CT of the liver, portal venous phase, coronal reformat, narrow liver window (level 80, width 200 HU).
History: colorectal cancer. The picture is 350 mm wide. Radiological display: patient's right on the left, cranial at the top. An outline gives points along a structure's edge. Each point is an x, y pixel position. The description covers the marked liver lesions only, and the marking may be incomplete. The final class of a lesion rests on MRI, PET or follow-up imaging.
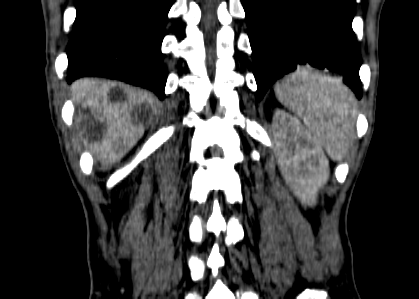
- Findings: This plane shows three marked liver lesions. (1) 33 x 24 mm oval hypoattenuating mass in the right liver lobe, outline (85, 105) (89, 105) (89, 107) (94, 112) (96, 112) (96, 114) (99, 117) (101, 117) (102, 120) (106, 120) (107, 131) (104, 134) (104, 138) (102, 140) (86, 140) (84, 134) (81, 133) (80, 131) (79, 120) (82, 108) (84, 108). (2) 21 x 21 mm hypoattenuating focal lesion in the right lobe, about 35 HU, outline (142, 100) (145, 100) (146, 103) (149, 103) (154, 112) (153, 119) (147, 124) (147, 126) (138, 126) (137, 123) (134, 123) (130, 119) (130, 110) (132, 105) (135, 105) (136, 103) (141, 103). (3) Hypoattenuating lesion, 16 x 15 mm, about 25 HU, in the right liver lobe, outline (114, 84) (120, 84) (122, 88) (126, 91) (126, 97) (125, 99) (122, 100) (122, 102) (114, 102) (114, 100) (111, 99) (108, 95) (109, 89).
- Appearance: Lesion 1 measures about 35 HU relative to about 85 HU in the background liver.
- Impression: Three liver lesions in the right lobe, the largest 33 mm on this plane. All are hypoattenuating to the liver.
- Outcome: All of them proved malignant.